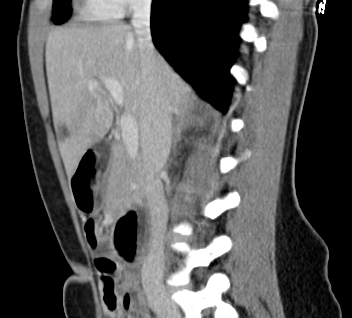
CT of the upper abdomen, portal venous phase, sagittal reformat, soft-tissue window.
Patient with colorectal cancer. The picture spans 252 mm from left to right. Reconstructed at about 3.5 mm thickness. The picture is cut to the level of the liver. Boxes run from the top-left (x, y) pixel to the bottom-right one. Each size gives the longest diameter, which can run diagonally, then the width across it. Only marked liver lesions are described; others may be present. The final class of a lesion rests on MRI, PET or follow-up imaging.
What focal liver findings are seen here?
Hypoattenuating lesion in the left hepatic lobe, about 13 x 7 mm.
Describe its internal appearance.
It measures about 45 HU relative to about 105 HU in the background liver.
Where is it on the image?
Location on the image: (57, 124) to (66, 141).
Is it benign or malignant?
It proved benign.